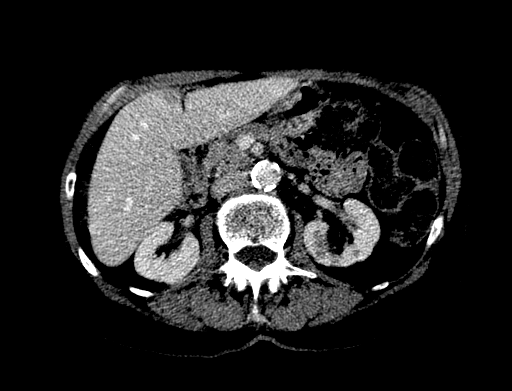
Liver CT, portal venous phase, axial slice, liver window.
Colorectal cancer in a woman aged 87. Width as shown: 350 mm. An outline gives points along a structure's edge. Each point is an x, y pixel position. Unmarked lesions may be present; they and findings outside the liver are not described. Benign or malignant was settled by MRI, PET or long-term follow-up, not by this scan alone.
- Findings: There is a mildly hypoattenuating lesion in the liver, measuring about 11 by 10 mm.
- Appearance: It has about 15 HU lower attenuation than the background liver (85 versus 100 HU).
- Position: (168, 89) (174, 89) (178, 95) (178, 99) (173, 103) (167, 102) (163, 95) (163, 91).
- Impression: Mildly hypoattenuating lesion of 11 mm in the liver.
- Outcome: Benign.